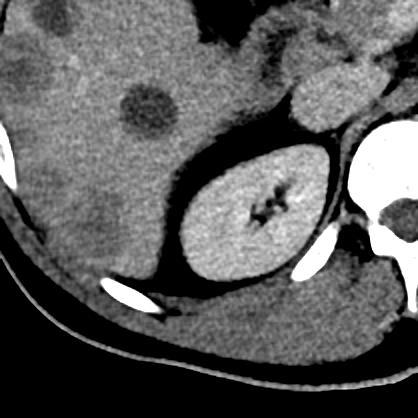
CT of the liver, portal venous phase, enlarged part of an axial slice, liver window, W 200 L 80.
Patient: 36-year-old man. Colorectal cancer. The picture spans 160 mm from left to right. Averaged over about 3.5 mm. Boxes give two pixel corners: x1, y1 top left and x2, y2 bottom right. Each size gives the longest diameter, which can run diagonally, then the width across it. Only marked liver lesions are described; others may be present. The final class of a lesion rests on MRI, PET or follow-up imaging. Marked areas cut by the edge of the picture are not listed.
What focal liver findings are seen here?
This slice shows at least three marked areas in the liver.
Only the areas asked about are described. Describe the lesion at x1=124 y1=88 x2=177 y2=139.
Round hypoattenuating lesion in the right lobe, about 2.2 x 2.0 cm. Its attenuation is about 25 HU; the background liver is about 85 HU. It is well defined. It proved malignant.
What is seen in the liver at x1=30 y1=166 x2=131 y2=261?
Hypoattenuating lesion in the right liver lobe, posteriorly, about 4.8 x 2.8 cm. It has about 25 HU lower attenuation than the background liver (60 versus 85 HU). It proved to be malignant.
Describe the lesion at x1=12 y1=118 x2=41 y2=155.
Hypoattenuating lesion in the right liver lobe, about 1.6 x 0.9 cm. Its attenuation is about 55 HU; the background liver is about 85 HU. It proved to be malignant.